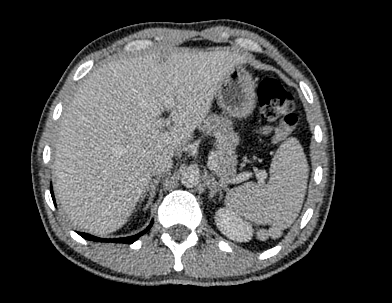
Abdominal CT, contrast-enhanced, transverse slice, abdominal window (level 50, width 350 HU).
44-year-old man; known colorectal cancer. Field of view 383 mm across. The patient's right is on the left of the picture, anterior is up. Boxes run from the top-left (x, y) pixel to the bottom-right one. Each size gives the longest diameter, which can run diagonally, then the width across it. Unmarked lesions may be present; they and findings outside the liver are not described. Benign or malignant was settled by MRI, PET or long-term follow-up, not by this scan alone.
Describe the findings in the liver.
A hypoattenuating focal lesion is seen in the left liver lobe; it measures about 1.2 x 0.9 cm on this slice.
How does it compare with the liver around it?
It measures about 60 HU relative to about 90 HU in the background liver.
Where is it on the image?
Its bounding box is (158, 54) to (169, 62).
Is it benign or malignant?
On further imaging or long-term follow-up, it proved malignant.